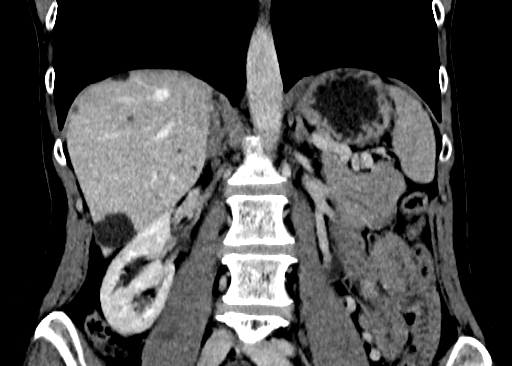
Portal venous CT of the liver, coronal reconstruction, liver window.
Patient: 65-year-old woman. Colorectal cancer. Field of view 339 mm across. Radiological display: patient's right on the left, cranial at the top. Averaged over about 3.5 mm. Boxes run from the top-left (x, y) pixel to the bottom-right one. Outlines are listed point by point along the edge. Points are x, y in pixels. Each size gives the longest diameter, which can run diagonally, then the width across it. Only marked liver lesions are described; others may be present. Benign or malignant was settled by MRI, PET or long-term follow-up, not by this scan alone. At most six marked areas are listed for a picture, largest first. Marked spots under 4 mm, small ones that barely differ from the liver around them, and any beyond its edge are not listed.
Description: This plane shows at least three marked liver lesions. (1) 2.8 x 2.6 cm markedly hypoattenuating focal lesion in the right liver lobe, in its inferior part, subcapsular, outline 105,212 124,212 126,216 130,216 135,232 133,238 125,240 122,244 117,245 116,247 104,247 102,244 99,244 96,238 97,230 95,229 95,225 98,221 102,220. (2) 0.7 x 0.4 cm hypoattenuating focal lesion in the right liver lobe, subcapsular, within (120, 74) to (127, 82). (3) 0.6 cm hypoattenuating lesion in the right hepatic lobe, within (127, 114) to (134, 120). Lesion 3 is under 1 cm, too small to characterize on CT. Lesion 1 measures about 10 HU relative to about 115 HU in the background liver. It is well defined.
Summary: Multiple liver lesions in the right lobe, up to 2.8 cm here. All are hypoattenuating to the liver.
Final classification: All of them were benign.